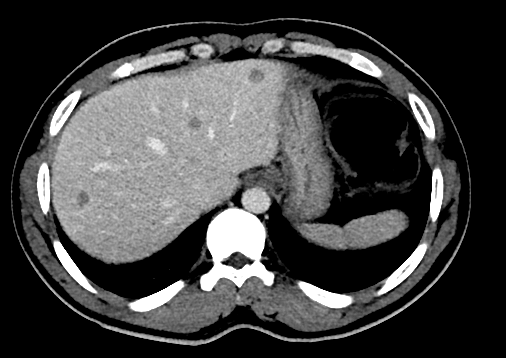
Portal venous liver CT, axial image, liver window.
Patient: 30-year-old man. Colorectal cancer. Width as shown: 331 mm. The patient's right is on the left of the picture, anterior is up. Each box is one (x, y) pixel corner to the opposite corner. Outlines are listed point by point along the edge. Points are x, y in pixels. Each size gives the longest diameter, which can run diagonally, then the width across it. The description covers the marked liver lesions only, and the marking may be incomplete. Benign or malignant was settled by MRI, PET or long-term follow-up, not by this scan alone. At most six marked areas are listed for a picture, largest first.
This slice shows three marked liver lesions. (1) 11 x 9 mm hypoattenuating lesion in the left lobe, outline 253,69 263,71 264,78 260,81 251,80 249,78 249,74. (2) Hypoattenuating lesion, 10 x 8 mm, about 70 HU, in the right lobe, outline 80,192 85,192 89,197 89,201 83,206 78,204 78,195. (3) Hypoattenuating focal lesion, 6 mm, in the liver, with the slice passing through its inferior margin, within (192, 120) to (198, 127). Lesion 3 is too small to characterize. Lesion 1 has about 30 HU lower attenuation than the background liver (80 versus 110 HU). All of them were classed as benign on MRI, PET or follow-up.